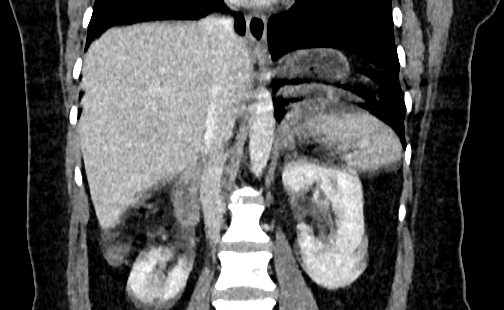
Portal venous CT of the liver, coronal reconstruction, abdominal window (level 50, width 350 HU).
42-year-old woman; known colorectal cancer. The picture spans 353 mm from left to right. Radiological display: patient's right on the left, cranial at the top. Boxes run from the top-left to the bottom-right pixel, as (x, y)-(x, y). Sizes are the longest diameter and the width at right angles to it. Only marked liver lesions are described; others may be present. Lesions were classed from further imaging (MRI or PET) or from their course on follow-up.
No liver lesion was outlined on this plane. Liver attenuation is about 120 HU.